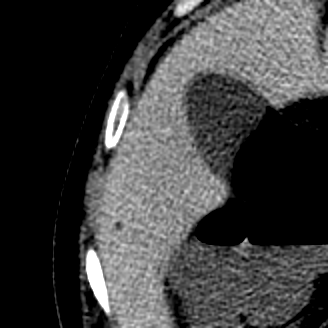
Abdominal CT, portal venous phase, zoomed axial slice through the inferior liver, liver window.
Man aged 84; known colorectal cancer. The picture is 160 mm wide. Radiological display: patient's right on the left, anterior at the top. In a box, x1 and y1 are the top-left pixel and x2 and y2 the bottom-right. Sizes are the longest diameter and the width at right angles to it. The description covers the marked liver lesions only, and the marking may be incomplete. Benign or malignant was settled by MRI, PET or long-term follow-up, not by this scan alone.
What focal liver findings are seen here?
This slice shows a hypoattenuating focal lesion of about 6 mm in the right lobe, inferiorly.
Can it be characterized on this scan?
It is too small to characterize on this CT alone.
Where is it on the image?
Location on the image: x1=112 y1=222 x2=123 y2=231.
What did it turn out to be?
On further imaging or long-term follow-up, it proved benign.